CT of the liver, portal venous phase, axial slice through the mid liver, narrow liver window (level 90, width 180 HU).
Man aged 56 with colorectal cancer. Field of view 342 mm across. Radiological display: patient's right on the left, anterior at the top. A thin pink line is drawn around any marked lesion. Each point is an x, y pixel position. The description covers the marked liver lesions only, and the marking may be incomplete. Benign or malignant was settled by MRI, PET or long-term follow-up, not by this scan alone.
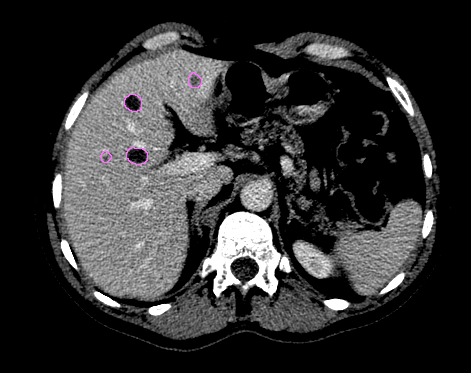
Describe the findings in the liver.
This slice shows four marked liver lesions.
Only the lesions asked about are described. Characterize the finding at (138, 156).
Oval markedly hypoattenuating focal lesion in the right hepatic lobe, about 15 x 11 mm. It measures about 5 HU relative to about 95 HU in the background liver. It is well circumscribed. It proved to be benign.
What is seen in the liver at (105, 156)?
Hypoattenuating focal lesion in the right lobe, about 4 mm. It is too small to characterize on this CT alone. On further imaging or long-term follow-up, it proved benign.
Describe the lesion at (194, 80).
Hypoattenuating lesion in the liver, about 7 mm. It is too small to characterize on this CT alone. It was classed as benign.